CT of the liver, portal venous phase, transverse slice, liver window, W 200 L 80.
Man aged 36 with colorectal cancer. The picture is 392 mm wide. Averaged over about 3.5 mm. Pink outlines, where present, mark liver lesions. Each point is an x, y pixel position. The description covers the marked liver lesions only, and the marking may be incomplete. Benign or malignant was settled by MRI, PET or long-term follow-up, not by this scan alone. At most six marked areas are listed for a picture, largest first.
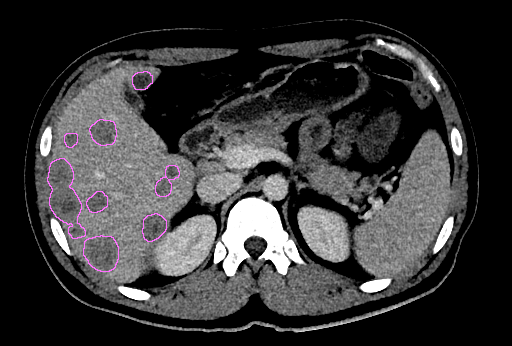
This slice shows nine marked areas in the liver. Some of them are parts of one outlined lesion. (1) 6.2 x 2.3 cm mildly hypoattenuating mass lesion in the right liver lobe, at (65, 204). (2) 2.8 x 2.7 cm rounded hypoattenuating lesion in the right liver lobe, posteriorly, about 60 HU, at (102, 252). (3) Rounded hypoattenuating lesion, 2.0 x 1.9 cm, about 60 HU, in the right liver lobe, at (103, 132). (4) 2.1 x 1.7 cm hypoattenuating lesion in the right lobe, posteriorly, about 55 HU, at (155, 225). (5) 1.7 x 1.3 cm hypoattenuating lesion in the right hepatic lobe, about 50 HU, at (98, 201). (6) 1.5 x 1.2 cm hypoattenuating lesion in the right liver lobe, anteriorly, subcapsular, about 25 HU, at (141, 80). Area 1's attenuation is about 60 HU; the background liver is about 80 HU. All of them were classed as malignant on MRI, PET or follow-up.